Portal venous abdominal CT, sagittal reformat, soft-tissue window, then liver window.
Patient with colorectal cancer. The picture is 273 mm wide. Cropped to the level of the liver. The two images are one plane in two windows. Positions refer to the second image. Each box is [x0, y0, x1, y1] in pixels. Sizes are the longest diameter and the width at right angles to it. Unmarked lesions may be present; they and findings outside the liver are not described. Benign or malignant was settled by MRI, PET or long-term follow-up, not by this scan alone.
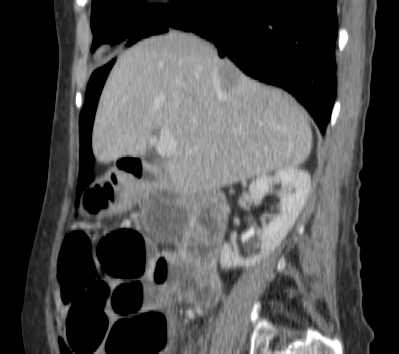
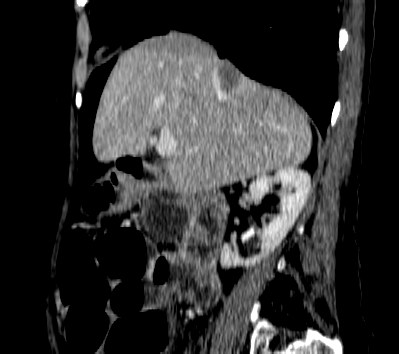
- Findings: There is an ovoid hypoattenuating focal lesion in the liver, subcapsular, measuring about 2.1 x 1.4 cm.
- Appearance: It measures about 55 HU relative to about 90 HU in the background liver.
- Position: [218, 61, 240, 90].
- Impression: Ovoid hypoattenuating focal lesion of 2.1 cm in the liver.
- Outcome: Malignant lesion.